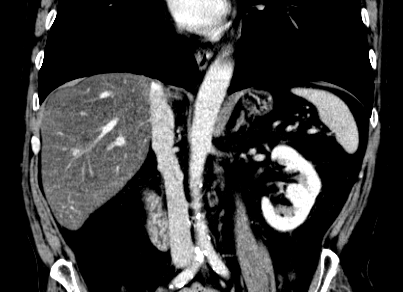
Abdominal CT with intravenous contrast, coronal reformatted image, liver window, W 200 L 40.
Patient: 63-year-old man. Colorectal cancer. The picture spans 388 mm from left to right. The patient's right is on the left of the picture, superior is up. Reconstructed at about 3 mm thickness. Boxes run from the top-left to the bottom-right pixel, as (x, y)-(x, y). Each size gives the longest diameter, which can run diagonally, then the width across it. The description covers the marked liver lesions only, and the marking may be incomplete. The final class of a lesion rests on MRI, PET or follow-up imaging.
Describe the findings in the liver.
No liver lesion is outlined on this plane.